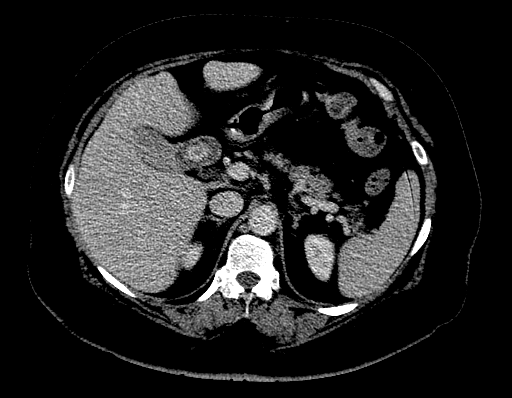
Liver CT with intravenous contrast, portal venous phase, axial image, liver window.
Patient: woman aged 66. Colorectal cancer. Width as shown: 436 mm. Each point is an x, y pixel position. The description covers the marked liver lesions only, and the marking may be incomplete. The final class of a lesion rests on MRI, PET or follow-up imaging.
Liver: No focal lesion was marked in the liver shown.